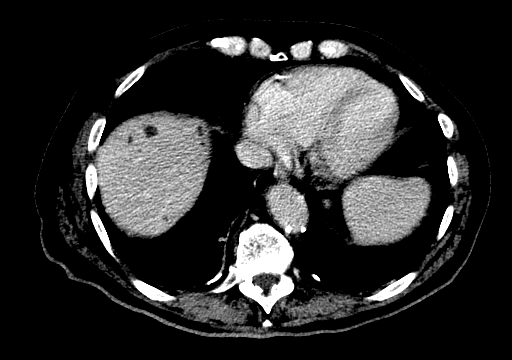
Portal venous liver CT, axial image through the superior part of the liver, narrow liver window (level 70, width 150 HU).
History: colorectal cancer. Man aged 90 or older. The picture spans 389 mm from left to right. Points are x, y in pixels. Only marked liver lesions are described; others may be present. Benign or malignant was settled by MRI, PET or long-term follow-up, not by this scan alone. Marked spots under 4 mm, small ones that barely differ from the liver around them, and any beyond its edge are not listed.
At least four marked liver lesions are seen on this slice. (1) Round markedly hypoattenuating lesion, 12 x 10 mm, in the right liver lobe, near the hepatic dome, at (149, 130). (2) Hypoattenuating lesion, 10 x 5 mm, in the liver, near the dome, at (199, 130). (3) Hypoattenuating lesion, 8 x 5 mm, in the right hepatic lobe, near the hepatic dome, at (130, 139). (4) 5 mm hypoattenuating lesion in the right hepatic lobe, near the dome, posteriorly, at (166, 218). Lesions 3 and 4 are too small to characterize on this CT alone. Lesion 1's attenuation is about 15 HU; the background liver is about 85 HU. It is well defined. All of them proved to be benign.